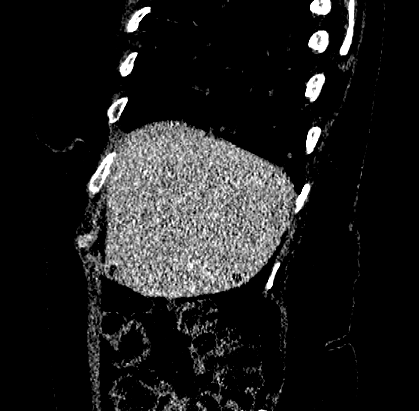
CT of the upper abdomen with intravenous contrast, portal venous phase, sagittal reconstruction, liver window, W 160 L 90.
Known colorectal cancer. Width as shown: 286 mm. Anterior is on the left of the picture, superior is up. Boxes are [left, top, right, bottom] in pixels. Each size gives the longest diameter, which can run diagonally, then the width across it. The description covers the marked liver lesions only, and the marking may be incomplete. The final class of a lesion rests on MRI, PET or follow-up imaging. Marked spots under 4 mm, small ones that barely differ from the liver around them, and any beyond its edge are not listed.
{"findings": "At least two marked liver lesions are seen on this plane. (1) Hypoattenuating focal lesion, 9 by 5 mm, in the right hepatic lobe, inferiorly, within [230, 275, 242, 281]. (2) Hypoattenuating lesion, 8 by 6 mm, in the right liver lobe, in its inferior part, anteriorly, within [107, 266, 117, 274].", "appearance": "They are under 1 cm, too small to characterize on CT.", "impression": "Multiple liver lesions in the right lobe, up to 9 mm here.", "outcome": "Both were classed as benign on MRI, PET or follow-up."}